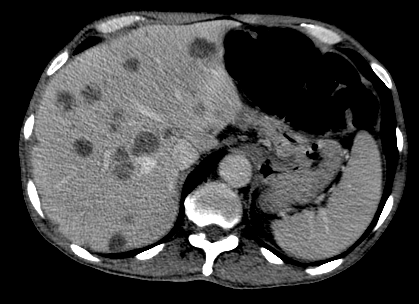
Liver CT, portal venous phase, transverse slice, narrow liver window (level 80, width 200 HU).
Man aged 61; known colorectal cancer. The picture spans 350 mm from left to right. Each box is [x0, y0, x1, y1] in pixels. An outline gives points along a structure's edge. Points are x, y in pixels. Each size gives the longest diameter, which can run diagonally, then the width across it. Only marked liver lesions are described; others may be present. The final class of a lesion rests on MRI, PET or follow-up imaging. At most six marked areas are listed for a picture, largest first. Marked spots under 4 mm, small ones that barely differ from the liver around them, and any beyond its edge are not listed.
Findings: At least 12 marked liver lesions are seen on this slice. (1) 48 by 25 mm hypoattenuating lesion mainly in the right lobe, outline 142,133 150,133 156,136 158,140 158,148 150,155 131,155 129,160 134,169 127,179 120,179 114,173 116,164 114,154 120,147 130,150 136,136. (2) 24 by 18 mm ovoid hypoattenuating lesion in the left lobe, within [189, 37, 216, 58]. (3) Hypoattenuating lesion, 19 by 15 mm, in the right liver lobe, within [56, 90, 75, 111]. (4) Hypoattenuating focal lesion, 17 by 15 mm, in the right liver lobe, within [82, 86, 101, 104]. (5) Round hypoattenuating focal lesion, 16 by 14 mm, in the right hepatic lobe, within [74, 139, 92, 156]. (6) Rounded hypoattenuating focal lesion, 16 by 14 mm, in the right liver lobe, subcapsular, within [108, 234, 126, 251]. Lesion 1 measures about 50 HU relative to about 90 HU in the background liver.
Conclusion: Multiple liver lesions in both lobes, up to 48 mm here. All are hypoattenuating to the liver.
Final class: All of them proved malignant.